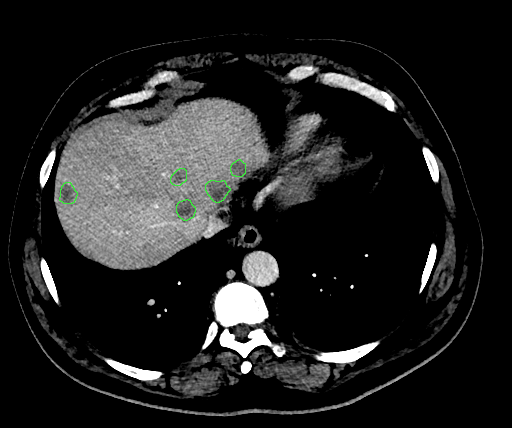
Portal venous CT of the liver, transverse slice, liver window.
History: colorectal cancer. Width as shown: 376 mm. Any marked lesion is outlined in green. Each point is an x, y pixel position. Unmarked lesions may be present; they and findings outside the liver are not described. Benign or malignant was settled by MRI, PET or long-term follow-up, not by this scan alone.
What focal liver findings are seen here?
Five marked liver lesions are seen on this slice.
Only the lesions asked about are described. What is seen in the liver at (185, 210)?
Rounded hypoattenuating lesion in the liver, about 14 by 13 mm. This slice passes through the superior margin of the lesion. Its attenuation is about 50 HU; the background liver is about 85 HU. It proved malignant.
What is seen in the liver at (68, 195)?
Oval hypoattenuating lesion in the right lobe, about 15 by 11 mm. Its attenuation is about 55 HU; the background liver is about 80 HU. It proved to be malignant.
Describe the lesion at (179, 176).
Oval hypoattenuating lesion in the liver, about 10 by 7 mm. It measures about 55 HU relative to about 80 HU in the background liver. It was classed as malignant.